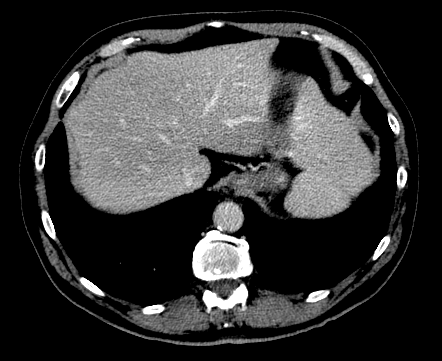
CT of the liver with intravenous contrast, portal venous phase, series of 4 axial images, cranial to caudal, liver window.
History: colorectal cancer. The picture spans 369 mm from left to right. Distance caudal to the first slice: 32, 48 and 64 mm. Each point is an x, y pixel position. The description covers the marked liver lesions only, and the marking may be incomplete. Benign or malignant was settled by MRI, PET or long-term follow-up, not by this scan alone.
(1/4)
No liver lesion was outlined on this slice.
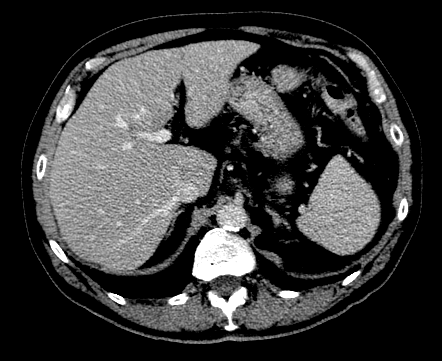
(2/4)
No liver lesion is outlined on this slice.
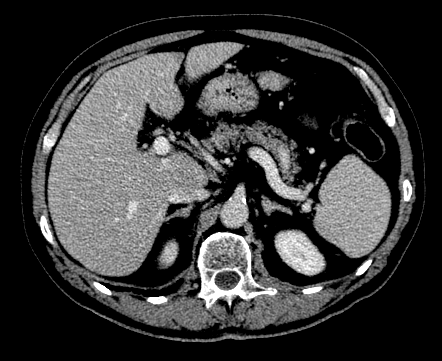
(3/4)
No focal lesion was marked in the liver shown.
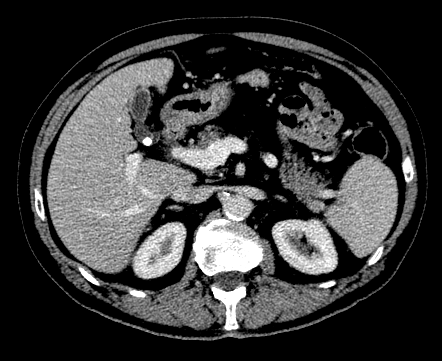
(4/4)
No focal lesion was marked in the liver shown.
IMPRESSION: No liver lesion was marked on any slice.